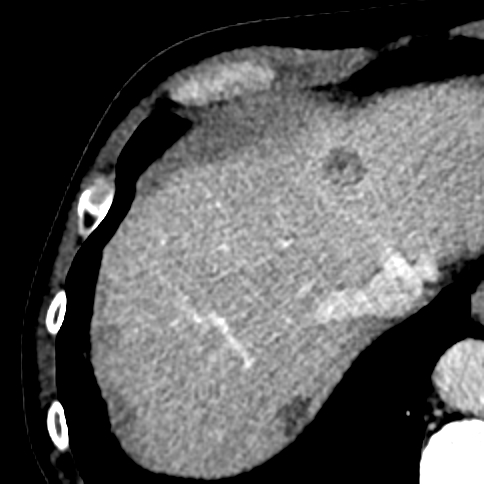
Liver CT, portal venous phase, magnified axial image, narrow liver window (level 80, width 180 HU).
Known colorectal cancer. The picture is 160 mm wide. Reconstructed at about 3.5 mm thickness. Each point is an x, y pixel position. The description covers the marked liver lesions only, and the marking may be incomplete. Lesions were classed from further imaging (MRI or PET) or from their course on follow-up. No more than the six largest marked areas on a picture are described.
- Findings: This slice shows three marked liver lesions. (1) Heterogeneous lesion, 1.9 x 1.6 cm, in the liver, at (341, 166). (2) 1.6 x 1.2 cm oval hypoattenuating lesion in the right hepatic lobe, subcapsular, about 50 HU, at (297, 409). (3) Ovoid mildly hypoattenuating lesion, 1.1 x 0.8 cm, about 80 HU, in the right liver lobe, at (111, 335).
- Appearance: Most of lesion 1 measures between 70 and 90 HU, relative to about 105 HU in the background liver.
- Impression: Three liver lesions, the largest 1.9 cm on this slice.
- Outcome: All of them were malignant.